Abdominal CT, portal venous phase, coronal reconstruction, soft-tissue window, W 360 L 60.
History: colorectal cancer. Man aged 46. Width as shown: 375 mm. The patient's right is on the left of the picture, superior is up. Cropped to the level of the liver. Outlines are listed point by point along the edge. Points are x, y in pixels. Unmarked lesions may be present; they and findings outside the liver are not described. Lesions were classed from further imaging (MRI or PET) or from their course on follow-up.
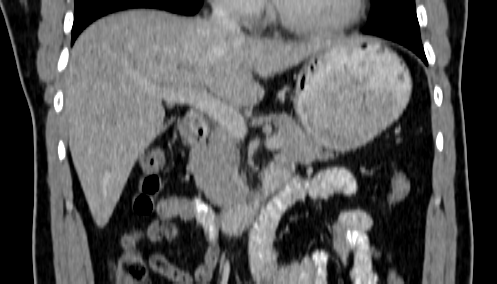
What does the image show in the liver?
Hypoattenuating lesion in the liver, about 15 by 9 mm.
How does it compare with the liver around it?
It measures about 65 HU relative to about 90 HU in the background liver.
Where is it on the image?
Its edge follows 178,61 189,61 189,63 194,66 194,71 192,73 181,71 180,68 176,67 178,66.
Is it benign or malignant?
Benign.